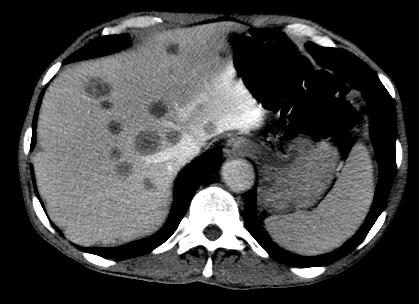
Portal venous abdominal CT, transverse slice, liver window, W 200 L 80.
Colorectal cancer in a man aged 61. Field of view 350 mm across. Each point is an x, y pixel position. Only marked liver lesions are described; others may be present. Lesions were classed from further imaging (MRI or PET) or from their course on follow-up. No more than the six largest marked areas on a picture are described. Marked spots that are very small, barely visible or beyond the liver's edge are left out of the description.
FINDINGS: At least 11 marked areas are seen in the liver on this slice. Areas 1 and 3 are parts of one outlined lesion. (1) 2.4 x 2.2 cm hypoattenuating focal lesion in the liver, at (147, 143). (2) Heterogeneous lesion, 3.2 x 2.2 cm, mostly 35 to 55 HU, in the right lobe, at (97, 89). (3) 2.8 x 1.6 cm hypoattenuating lesion in the right liver lobe, about 60 HU, at (123, 169). (4) 1.4 x 1.4 cm rounded hypoattenuating lesion in the liver, about 30 HU, at (158, 110). (5) 1.5 x 1.2 cm hypoattenuating lesion in the right liver lobe, about 40 HU, at (115, 128). (6) 1.3 x 1.1 cm hypoattenuating lesion in the liver, about 60 HU, at (175, 136). Area 1 has about 40 HU lower attenuation than the background liver (50 versus 90 HU).
Summary: Multiple liver lesions in both lobes, up to 3.2 cm here.
Outcome: MRI, PET or follow-up imaging showed all of them to be malignant.